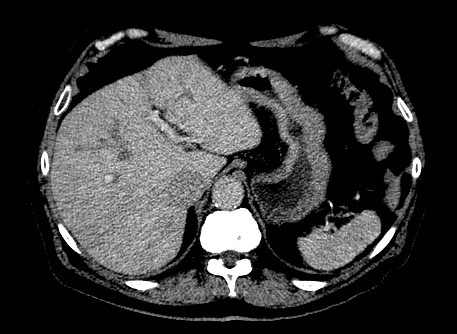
Liver CT with intravenous contrast, portal venous phase, axial image, liver window.
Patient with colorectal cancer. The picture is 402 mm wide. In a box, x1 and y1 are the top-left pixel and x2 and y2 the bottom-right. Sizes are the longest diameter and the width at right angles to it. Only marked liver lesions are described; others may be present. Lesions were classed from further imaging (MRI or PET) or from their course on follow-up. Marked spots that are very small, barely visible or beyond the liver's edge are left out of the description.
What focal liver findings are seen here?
No liver lesion was outlined on this slice. Liver attenuation is about 85 HU.